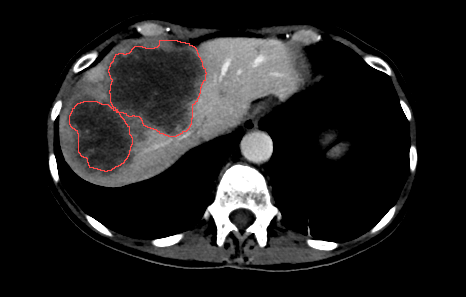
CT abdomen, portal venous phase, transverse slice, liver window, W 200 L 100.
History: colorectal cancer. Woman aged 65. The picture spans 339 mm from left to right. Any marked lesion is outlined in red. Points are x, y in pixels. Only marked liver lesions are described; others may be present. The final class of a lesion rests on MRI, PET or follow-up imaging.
FINDINGS: This slice shows two marked areas that are joined on neighboring slices. (1) 74 by 72 mm heterogeneous lesion in the liver, at (160, 85). (2) 54 by 40 mm hypoattenuating mass in the right lobe, about 35 HU, at (104, 139). Most of part 1 measures between 25 and 50 HU, relative to about 105 HU in the adjacent liver.
Outcome: On further imaging or long-term follow-up, the lesion proved malignant.